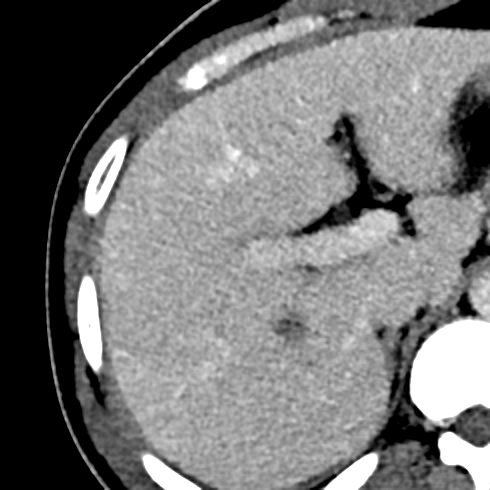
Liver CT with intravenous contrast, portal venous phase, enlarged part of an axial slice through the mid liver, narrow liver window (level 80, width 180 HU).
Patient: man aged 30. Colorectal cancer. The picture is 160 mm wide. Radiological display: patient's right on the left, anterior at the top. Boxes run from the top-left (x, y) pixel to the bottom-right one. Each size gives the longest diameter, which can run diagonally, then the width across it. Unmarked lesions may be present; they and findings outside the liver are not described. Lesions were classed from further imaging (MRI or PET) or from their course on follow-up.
Findings: There is a round hypoattenuating lesion in the right liver lobe, measuring about 13 by 12 mm. It measures about 65 HU relative to about 105 HU in the background liver. Its bounding box is (272, 306) to (311, 347).
IMPRESSION: Round hypoattenuating lesion in the right liver lobe, up to 13 mm here.
Outcome: MRI, PET or follow-up imaging showed it to be benign.